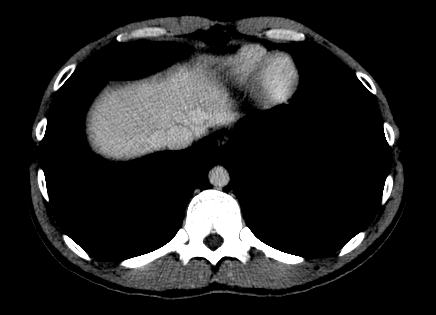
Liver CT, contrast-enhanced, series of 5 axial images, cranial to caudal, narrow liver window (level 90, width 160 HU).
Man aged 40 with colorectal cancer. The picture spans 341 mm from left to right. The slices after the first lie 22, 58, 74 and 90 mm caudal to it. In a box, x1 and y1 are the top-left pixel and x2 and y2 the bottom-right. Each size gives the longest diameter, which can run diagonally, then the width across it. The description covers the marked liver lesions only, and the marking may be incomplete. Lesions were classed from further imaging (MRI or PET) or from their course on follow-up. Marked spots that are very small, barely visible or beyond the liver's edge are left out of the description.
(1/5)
No focal lesion was marked in the liver shown. The liver measures about 105 HU.
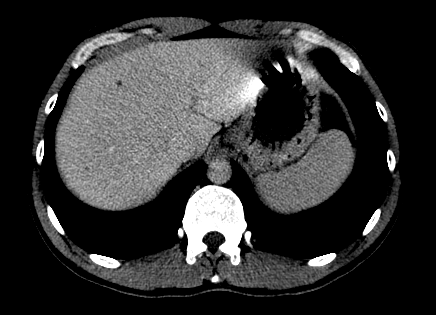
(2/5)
A hypoattenuating focal lesion is seen in the liver; it measures about 0.7 cm on this slice. It is under 1 cm, too small to characterize on CT. Position: x1=114 y1=79 x2=121 y2=86.
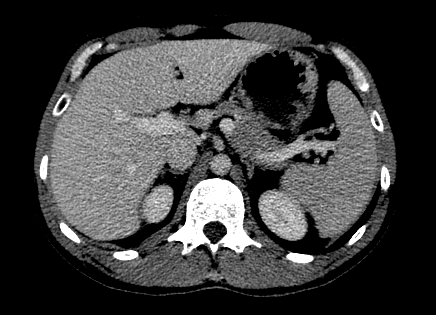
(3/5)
No focal lesion was marked in the liver shown. The liver measures about 100 HU.
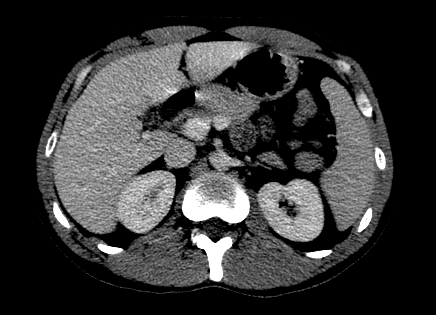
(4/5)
No focal lesion was marked in the liver shown. The liver measures about 100 HU.
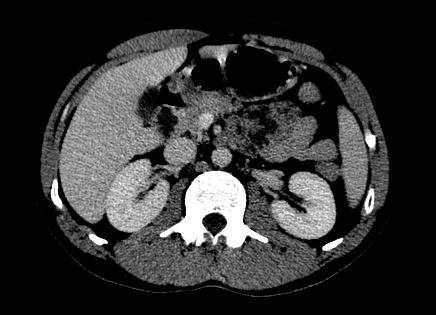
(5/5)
No liver lesion is outlined on this slice. The liver measures about 100 HU.
Summary: These slices show one marked liver lesion.
Outcome: On further imaging or long-term follow-up, it proved benign.